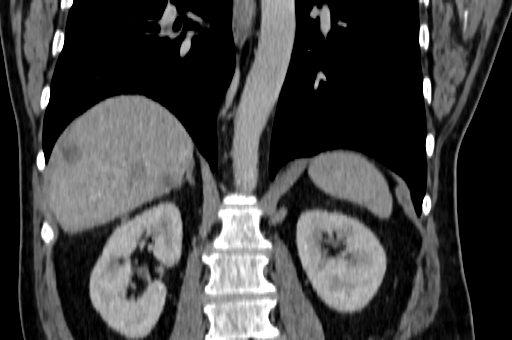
CT abdomen with intravenous contrast, portal venous phase, coronal reconstruction, soft-tissue window, W 360 L 60.
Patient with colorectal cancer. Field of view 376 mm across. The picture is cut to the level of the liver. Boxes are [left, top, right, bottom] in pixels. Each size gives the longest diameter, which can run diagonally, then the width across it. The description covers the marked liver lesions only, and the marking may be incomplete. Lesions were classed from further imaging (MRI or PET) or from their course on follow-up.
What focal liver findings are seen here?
This plane shows three marked liver lesions.
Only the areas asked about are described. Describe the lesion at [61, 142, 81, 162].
Hypoattenuating focal lesion in the right hepatic lobe, about 16 by 15 mm. It measures about 35 HU relative to about 80 HU in the background liver. It proved to be malignant.
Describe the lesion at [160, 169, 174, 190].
Hypoattenuating lesion in the right liver lobe, subcapsular, about 17 by 12 mm. It measures about 40 HU relative to about 80 HU in the background liver. It was classed as malignant.
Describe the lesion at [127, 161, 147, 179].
Hypoattenuating lesion in the right hepatic lobe, about 16 by 14 mm. It measures about 55 HU relative to about 80 HU in the background liver. It proved to be malignant.